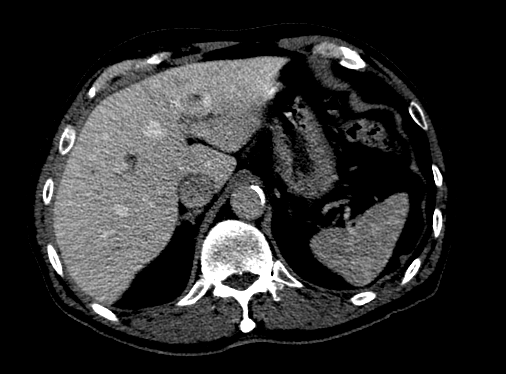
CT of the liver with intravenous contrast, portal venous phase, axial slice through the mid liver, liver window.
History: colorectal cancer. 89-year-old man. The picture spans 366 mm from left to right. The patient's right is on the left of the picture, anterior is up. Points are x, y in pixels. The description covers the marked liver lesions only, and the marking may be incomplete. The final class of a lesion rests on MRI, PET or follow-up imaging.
Description: Two focal liver lesions are marked on this slice. (1) 9 by 7 mm hypoattenuating lesion in the left hepatic lobe, at (197, 98). (2) 5 mm hypoattenuating lesion in the left hepatic lobe, at (210, 116). Lesion 2 is too small to characterize.
Conclusion: Two liver lesions in the left lobe, the larger 9 mm on this slice.
Final classification: Both proved benign.